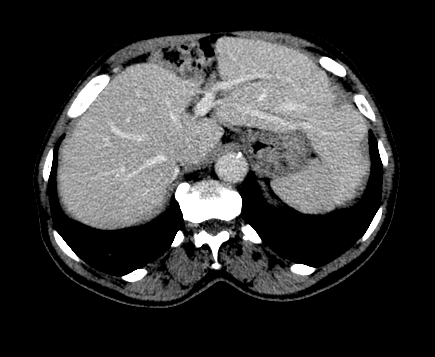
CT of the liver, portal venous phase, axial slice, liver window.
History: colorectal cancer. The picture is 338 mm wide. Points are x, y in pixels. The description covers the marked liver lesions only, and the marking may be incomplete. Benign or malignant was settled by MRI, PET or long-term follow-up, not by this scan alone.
{"findings": "No focal lesion was marked in the liver shown."}